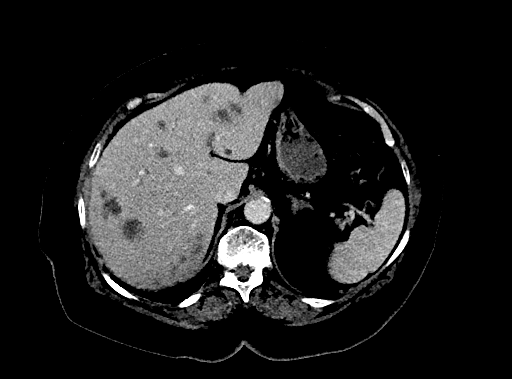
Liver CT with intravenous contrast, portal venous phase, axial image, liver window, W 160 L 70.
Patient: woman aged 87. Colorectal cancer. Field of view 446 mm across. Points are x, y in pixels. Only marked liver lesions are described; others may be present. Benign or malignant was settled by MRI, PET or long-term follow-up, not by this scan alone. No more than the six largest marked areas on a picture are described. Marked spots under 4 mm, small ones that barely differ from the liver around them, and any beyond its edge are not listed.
Description: This slice shows at least five marked areas in the liver. Areas 1 and 2 join outside this slice. (1) 20 x 19 mm rounded heterogeneous lesion in the right liver lobe, at (132, 229). (2) Heterogeneous lesion, 26 x 17 mm, mostly 25 to 50 HU, in the right lobe, at (111, 206). (3) Lobulated or irregular hypoattenuating lesion, 24 x 13 mm, about 45 HU, in the left lobe, at (224, 116). (4) 9 x 7 mm hypoattenuating focal lesion in the right lobe, at (163, 154). (5) Hypoattenuating focal lesion, 6 mm, in the left hepatic lobe, at (227, 151). Area 5 is too small to characterize on this CT alone. Area 1 measures mostly 25 to 50 HU, relative to about 80 HU in the background liver.
Conclusion: Multiple liver lesions in both lobes, up to 26 mm here.
Outcome: Those listed were malignant.